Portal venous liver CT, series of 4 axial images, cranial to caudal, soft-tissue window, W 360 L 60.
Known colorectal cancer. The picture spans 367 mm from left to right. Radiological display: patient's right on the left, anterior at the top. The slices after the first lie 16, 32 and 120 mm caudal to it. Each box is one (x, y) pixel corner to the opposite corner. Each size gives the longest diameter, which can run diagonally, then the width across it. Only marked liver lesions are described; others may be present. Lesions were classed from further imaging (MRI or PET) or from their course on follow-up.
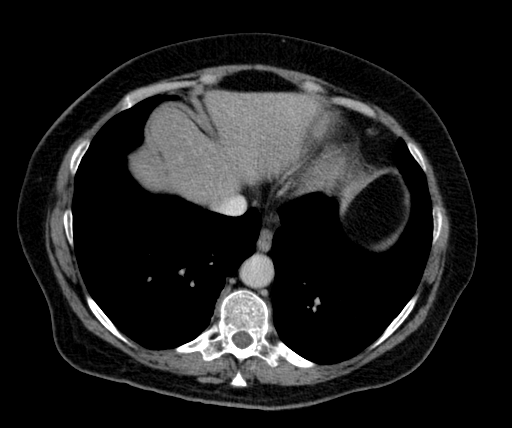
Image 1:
No focal lesion was marked in the liver shown. The liver measures about 75 HU.
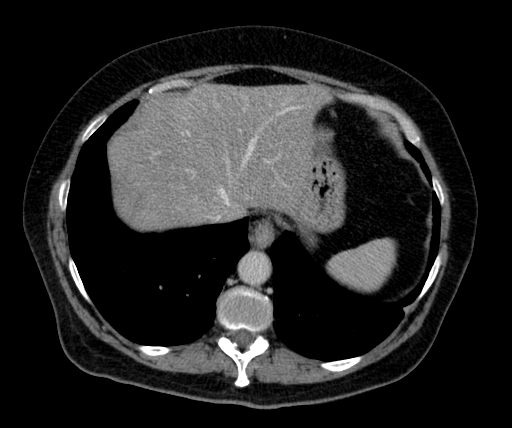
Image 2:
No focal lesion was marked in the liver shown. The liver measures about 75 HU.
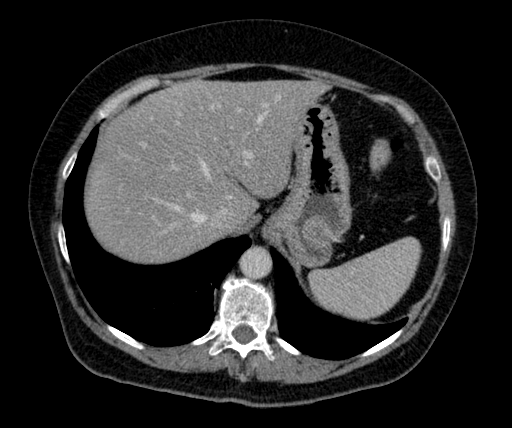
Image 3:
No focal liver lesion is marked on this slice. Liver attenuation is about 75 HU.
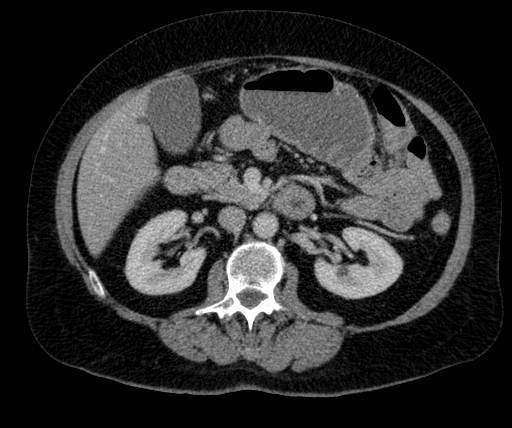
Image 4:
This slice shows a hypoattenuating lesion of about 0.9 x 0.5 cm in the liver. It is under 1 cm, too small to characterize on CT. It lies within (137, 117) to (148, 123).
Summary: One liver lesion is marked in the scan.
Outcome: MRI, PET or follow-up imaging showed it to be benign.